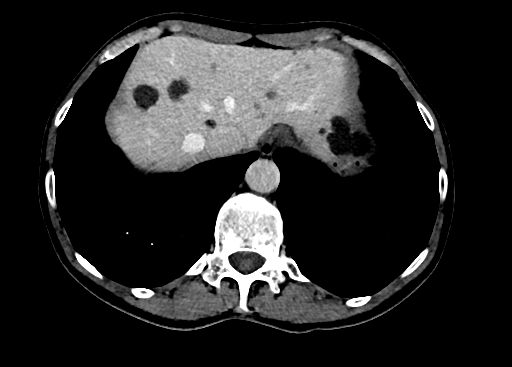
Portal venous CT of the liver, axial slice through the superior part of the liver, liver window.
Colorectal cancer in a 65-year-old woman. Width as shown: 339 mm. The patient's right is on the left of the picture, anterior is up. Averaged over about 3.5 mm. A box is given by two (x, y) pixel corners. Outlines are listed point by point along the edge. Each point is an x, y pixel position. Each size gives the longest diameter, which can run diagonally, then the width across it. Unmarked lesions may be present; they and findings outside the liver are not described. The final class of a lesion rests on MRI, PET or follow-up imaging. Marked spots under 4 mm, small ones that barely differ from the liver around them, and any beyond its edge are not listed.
This slice shows at least six marked liver lesions. (1) Markedly hypoattenuating lesion, 36 by 28 mm, mostly in the left hepatic lobe, outline (334, 116) (341, 116) (346, 119) (346, 125) (340, 133) (341, 138) (351, 143) (364, 141) (368, 145) (367, 150) (362, 153) (352, 153) (345, 158) (337, 158) (331, 152) (328, 142) (326, 141) (326, 137) (319, 134) (319, 129) (324, 128) (328, 130) (331, 127) (330, 120). (2) Markedly hypoattenuating focal lesion, 18 by 18 mm, in the liver, within (133, 84)-(159, 111). (3) 15 by 11 mm ovoid markedly hypoattenuating focal lesion in the liver, within (169, 79)-(187, 99). (4) Hypoattenuating focal lesion, 7 mm, in the left hepatic lobe, with the slice passing through its inferior margin, within (267, 90)-(277, 98). (5) 7 mm hypoattenuating lesion in the liver, within (206, 120)-(215, 127). (6) 6 mm hypoattenuating lesion in the left liver lobe, within (210, 62)-(218, 71). Lesions 5 and 6 are under 1 cm, too small to characterize on CT. Lesion 1 has about 105 HU lower attenuation than the adjacent liver (-15 versus 90 HU). All of them were classed as benign on MRI, PET or follow-up.